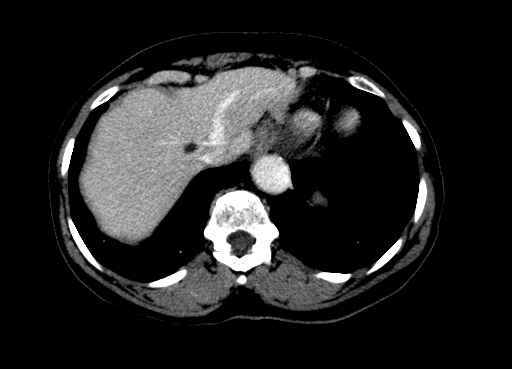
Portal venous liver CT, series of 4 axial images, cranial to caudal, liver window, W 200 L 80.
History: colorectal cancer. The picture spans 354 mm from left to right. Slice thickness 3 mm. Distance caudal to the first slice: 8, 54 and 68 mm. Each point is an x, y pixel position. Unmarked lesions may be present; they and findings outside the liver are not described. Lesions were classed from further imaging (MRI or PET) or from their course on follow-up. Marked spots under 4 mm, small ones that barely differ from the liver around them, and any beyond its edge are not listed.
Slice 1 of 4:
Hypoattenuating focal lesion in the liver, about 9 by 7 mm. Position: (191, 147).
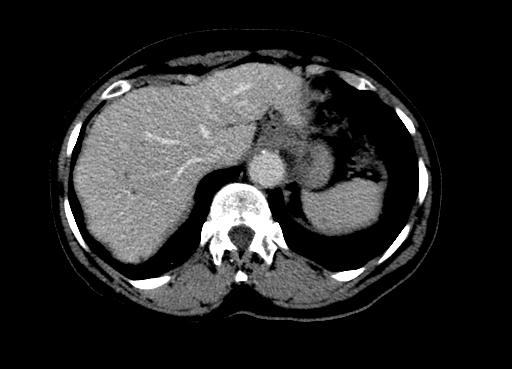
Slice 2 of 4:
Hypoattenuating lesion in the right hepatic lobe, about 8 by 4 mm. It is too small to characterize. Position: (125, 173).
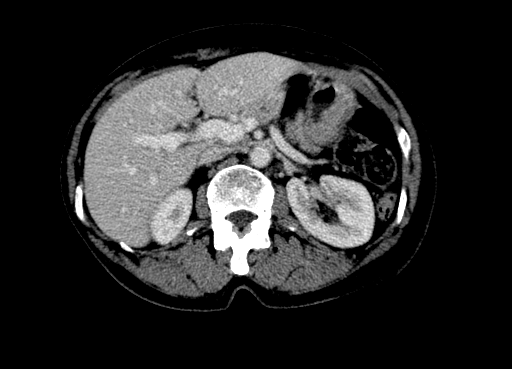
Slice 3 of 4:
No focal lesion was marked in the liver shown. The liver measures about 105 HU.
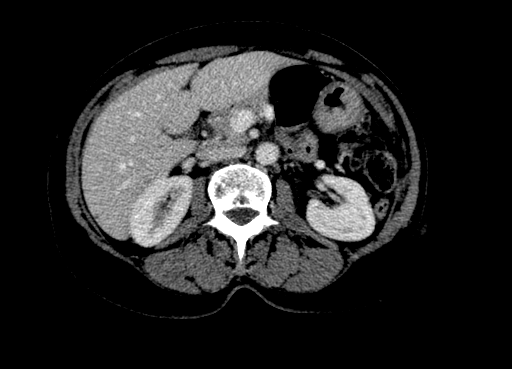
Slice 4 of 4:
There is a hypoattenuating lesion in the right hepatic lobe, posteriorly, measuring about 4 mm. It is too small to characterize on this CT alone. It lies at (97, 216).
Conclusion: These slices show three marked liver lesions.
Outcome: All of them were benign.